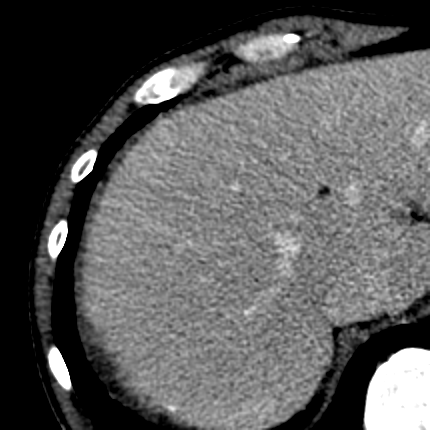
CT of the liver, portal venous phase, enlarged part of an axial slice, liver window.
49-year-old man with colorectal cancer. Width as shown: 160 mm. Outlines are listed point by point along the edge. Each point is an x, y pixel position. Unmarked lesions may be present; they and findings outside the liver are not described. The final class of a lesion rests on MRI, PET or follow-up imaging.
FINDINGS: This slice shows a hypoattenuating focal lesion of about 5 mm in the liver. It is too small to characterize on this CT alone. Outline: 324,184 329,186 329,195 318,195 318,186.
Summary: Hypoattenuating focal lesion in the liver, up to 5 mm here.
Outcome: It was classed as benign on MRI, PET or follow-up.